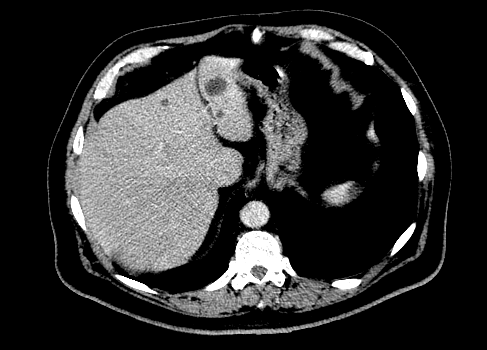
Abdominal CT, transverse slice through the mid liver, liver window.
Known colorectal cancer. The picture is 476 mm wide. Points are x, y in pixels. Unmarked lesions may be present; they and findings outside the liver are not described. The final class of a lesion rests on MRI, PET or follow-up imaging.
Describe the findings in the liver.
Three marked liver lesions are seen on this slice.
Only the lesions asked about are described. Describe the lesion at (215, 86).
Markedly hypoattenuating lesion in the liver, about 23 x 16 mm. Its attenuation is about 15 HU; the background liver is about 75 HU. It is well defined. It proved to be benign.
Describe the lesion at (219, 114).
Hypoattenuating lesion in the left liver lobe, about 10 x 8 mm. It proved benign.
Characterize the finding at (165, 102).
Hypoattenuating focal lesion in the liver, about 7 mm. It is under 1 cm, too small to characterize on CT. On further imaging or long-term follow-up, it proved benign.